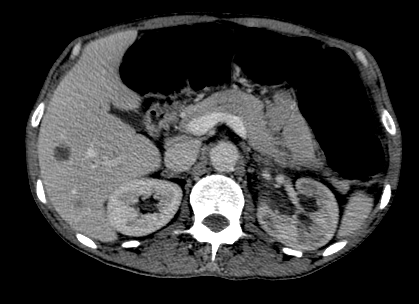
Abdominal CT with intravenous contrast, portal venous phase, transverse slice, narrow liver window (level 80, width 200 HU).
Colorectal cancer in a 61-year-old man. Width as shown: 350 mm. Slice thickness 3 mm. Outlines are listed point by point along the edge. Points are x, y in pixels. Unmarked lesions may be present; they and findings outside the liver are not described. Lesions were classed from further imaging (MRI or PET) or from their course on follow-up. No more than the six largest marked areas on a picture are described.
FINDINGS: Two focal liver lesions are marked on this slice. (1) Rounded hypoattenuating lesion, 12 by 11 mm, in the right hepatic lobe, outline (62, 146) (68, 150) (69, 155) (66, 159) (59, 159) (56, 156) (55, 152) (56, 149). (2) 8 by 6 mm hypoattenuating focal lesion in the right hepatic lobe, outline (78, 200) (83, 202) (82, 205) (78, 207) (75, 206) (74, 203) (75, 201). Lesion 1's attenuation is about 35 HU; the background liver is about 90 HU.
Impression: Two liver lesions in the right lobe, the larger 12 mm on this slice.
Outcome: MRI, PET or follow-up imaging showed both to be malignant.